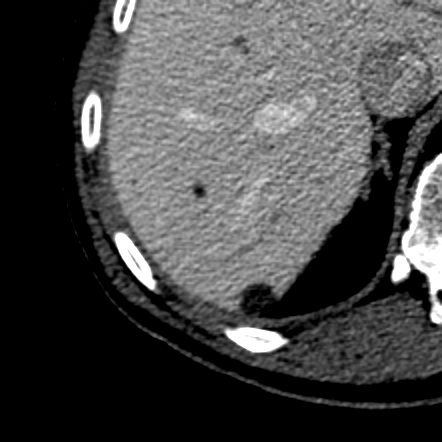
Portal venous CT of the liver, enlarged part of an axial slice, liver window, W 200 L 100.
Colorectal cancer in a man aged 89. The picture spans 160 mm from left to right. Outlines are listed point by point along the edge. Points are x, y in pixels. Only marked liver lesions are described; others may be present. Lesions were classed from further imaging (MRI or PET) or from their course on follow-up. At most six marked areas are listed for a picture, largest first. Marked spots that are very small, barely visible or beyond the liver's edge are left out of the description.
Liver: At least two marked liver lesions are seen on this slice. (1) Markedly hypoattenuating lesion, 1.5 x 1.1 cm, in the right liver lobe, posteriorly, subcapsular, outline 258,284 267,284 277,299 273,300 271,313 254,323 258,320 246,319 242,315 242,302 246,292. (2) Hypoattenuating focal lesion, 0.7 cm, in the right hepatic lobe, posteriorly, outline 196,180 203,180 209,188 203,199 198,199 190,191 192,182. Lesion 2 is under 1 cm, too small to characterize on CT. Lesion 1's attenuation is about 10 HU; the background liver is about 105 HU.
IMPRESSION: Multiple liver lesions in the right lobe, up to 1.5 cm here.
Final class: Both proved benign.